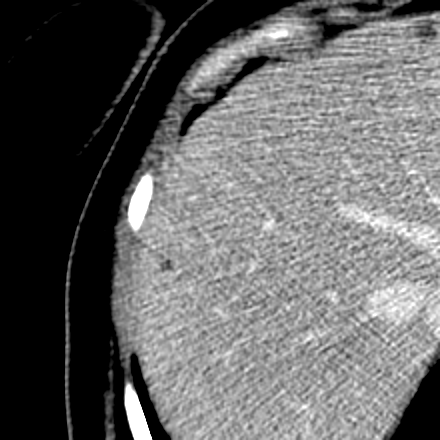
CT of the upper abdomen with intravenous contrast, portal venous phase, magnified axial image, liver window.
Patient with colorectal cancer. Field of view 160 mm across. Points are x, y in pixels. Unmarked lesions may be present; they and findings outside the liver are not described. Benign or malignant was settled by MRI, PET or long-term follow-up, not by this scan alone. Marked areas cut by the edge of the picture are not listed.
Findings: This slice shows a hypoattenuating lesion of about 0.9 x 0.6 cm in the right lobe. It is too small to characterize on this CT alone. Position: (167, 265).
Conclusion: Hypoattenuating lesion of 0.9 cm in the right lobe.
Outcome: It was classed as benign on MRI, PET or follow-up.